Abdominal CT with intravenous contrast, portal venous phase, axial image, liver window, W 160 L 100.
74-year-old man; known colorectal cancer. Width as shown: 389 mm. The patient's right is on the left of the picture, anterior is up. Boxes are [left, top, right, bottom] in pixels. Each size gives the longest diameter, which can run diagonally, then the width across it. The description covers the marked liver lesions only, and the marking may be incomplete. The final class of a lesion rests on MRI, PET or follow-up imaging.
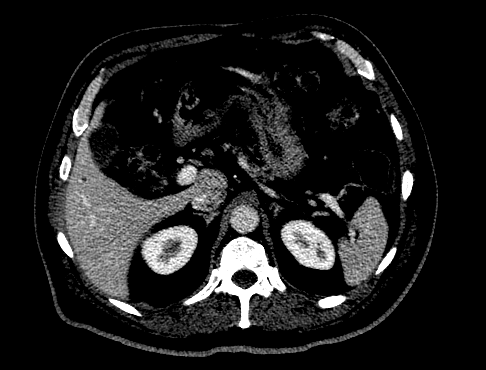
This slice shows a hypoattenuating focal lesion of about 6 x 4 mm in the right hepatic lobe. It is too small to characterize on this CT alone. It lies within [80, 177, 86, 182]. MRI, PET or follow-up imaging showed it to be benign.